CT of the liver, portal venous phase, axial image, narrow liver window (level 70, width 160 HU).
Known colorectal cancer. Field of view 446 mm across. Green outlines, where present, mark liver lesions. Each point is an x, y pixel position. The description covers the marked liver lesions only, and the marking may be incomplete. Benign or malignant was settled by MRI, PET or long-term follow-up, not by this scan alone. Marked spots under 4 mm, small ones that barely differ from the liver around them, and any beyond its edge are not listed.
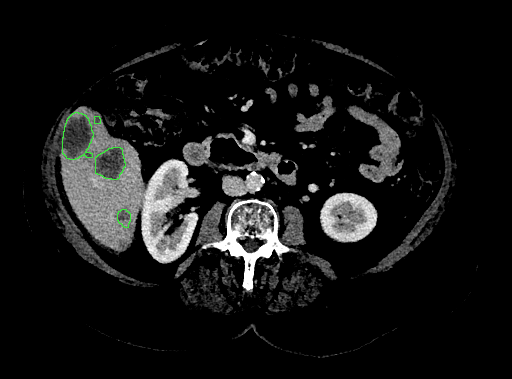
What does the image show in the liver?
At least three marked liver lesions are seen on this slice.
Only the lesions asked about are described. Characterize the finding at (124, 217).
Hypoattenuating focal lesion in the right hepatic lobe, about 1.5 x 1.0 cm. It has about 30 HU lower attenuation than the background liver (50 versus 80 HU). It was classed as malignant.
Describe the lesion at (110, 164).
Round hypoattenuating focal lesion in the right lobe, about 2.8 x 2.6 cm. Its attenuation is about 30 HU; the background liver is about 80 HU. It proved malignant.
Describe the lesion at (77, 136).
Hypoattenuating mass in the right hepatic lobe, about 4.1 x 3.1 cm. It has about 45 HU lower attenuation than the background liver (25 versus 70 HU). It proved malignant.